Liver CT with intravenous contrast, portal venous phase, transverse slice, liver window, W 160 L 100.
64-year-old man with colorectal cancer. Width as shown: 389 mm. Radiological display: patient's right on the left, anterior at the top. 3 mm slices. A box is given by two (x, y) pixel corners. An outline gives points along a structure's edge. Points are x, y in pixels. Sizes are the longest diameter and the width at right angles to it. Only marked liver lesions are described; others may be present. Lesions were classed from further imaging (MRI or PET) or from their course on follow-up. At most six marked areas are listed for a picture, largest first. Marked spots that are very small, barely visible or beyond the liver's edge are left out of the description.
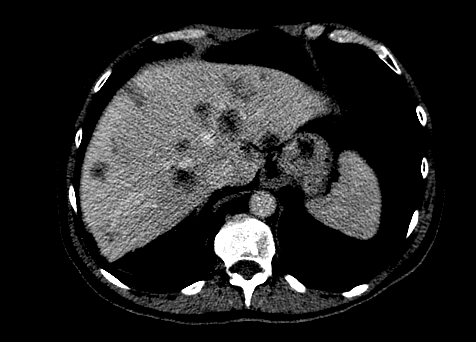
Liver: This slice shows at least eight marked areas in the liver. Areas 1 and 3 join outside this slice. (1) 24 by 21 mm round heterogeneous lesion in the left liver lobe, within (218, 109)-(243, 138). (2) Irregularly shaped hypoattenuating lesion, 36 by 21 mm, about 80 HU, in the left liver lobe, within (227, 72)-(268, 101). (3) Heterogeneous mass, 34 by 18 mm, mostly 30 to 70 HU, mainly in the left lobe, outline (266, 134) (276, 135) (279, 138) (279, 142) (265, 149) (263, 152) (264, 154) (259, 158) (255, 158) (253, 160) (246, 159) (240, 149) (243, 142) (245, 141) (251, 142) (258, 145) (260, 140). (4) Heterogeneous lesion, 27 by 21 mm, mostly 25 to 65 HU, in the liver, within (169, 166)-(195, 192). (5) Oval heterogeneous lesion, 20 by 13 mm, mostly 45 to 80 HU, in the liver, within (194, 103)-(211, 126). (6) Hypoattenuating focal lesion, 22 by 12 mm, about 75 HU, in the liver, within (119, 86)-(144, 105). Area 1's attenuation varies from about 35 to 65 HU, relative to about 100 HU in the background liver.
Impression: Multiple liver lesions in both lobes, up to 36 mm here.
Outcome: On further imaging or long-term follow-up, all of them proved benign.